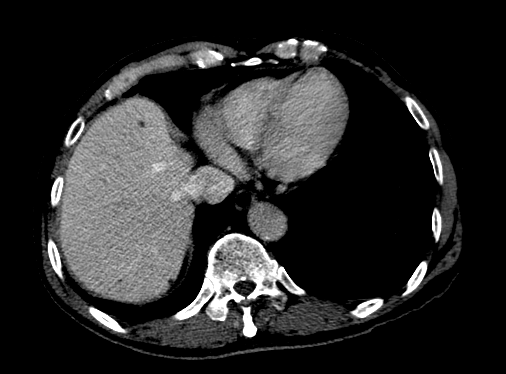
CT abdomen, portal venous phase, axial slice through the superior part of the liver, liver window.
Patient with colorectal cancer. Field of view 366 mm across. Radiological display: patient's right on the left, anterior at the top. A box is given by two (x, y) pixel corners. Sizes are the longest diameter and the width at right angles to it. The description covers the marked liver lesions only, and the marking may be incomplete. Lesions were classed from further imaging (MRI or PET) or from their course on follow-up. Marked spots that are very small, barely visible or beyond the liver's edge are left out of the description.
Findings: This slice shows at least two marked liver lesions. (1) Hypoattenuating lesion, 6 mm, in the liver, within (137, 120)-(145, 127). (2) Hypoattenuating lesion, 4 mm, in the right liver lobe, posteriorly, within (168, 279)-(173, 284). They are too small to characterize on this CT alone.
Conclusion: Multiple liver lesions, up to 6 mm here.
Outcome: MRI, PET or follow-up imaging showed both to be benign.